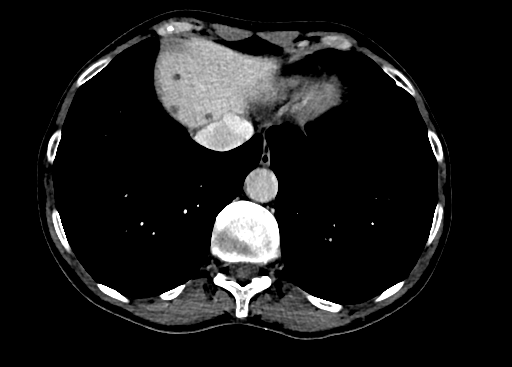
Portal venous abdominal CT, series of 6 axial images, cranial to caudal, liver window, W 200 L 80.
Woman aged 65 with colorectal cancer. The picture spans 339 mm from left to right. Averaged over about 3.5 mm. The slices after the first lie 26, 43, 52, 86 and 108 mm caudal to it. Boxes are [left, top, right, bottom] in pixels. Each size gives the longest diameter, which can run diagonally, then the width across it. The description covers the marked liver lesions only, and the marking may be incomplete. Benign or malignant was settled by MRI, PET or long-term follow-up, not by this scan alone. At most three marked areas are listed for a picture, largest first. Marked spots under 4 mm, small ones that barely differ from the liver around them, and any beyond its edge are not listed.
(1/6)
This slice shows three marked liver lesions. (1) Hypoattenuating lesion, 9 mm, in the liver, near the hepatic dome, subcapsular, with the slice passing through its superior margin, within [168, 104, 180, 116]. (2) 7 mm hypoattenuating lesion in the liver, near the hepatic dome, within [203, 113, 212, 121]. (3) Hypoattenuating lesion, 6 mm, in the liver, near the dome, within [173, 73, 180, 81]. Lesions 2 and 3 are too small to characterize.
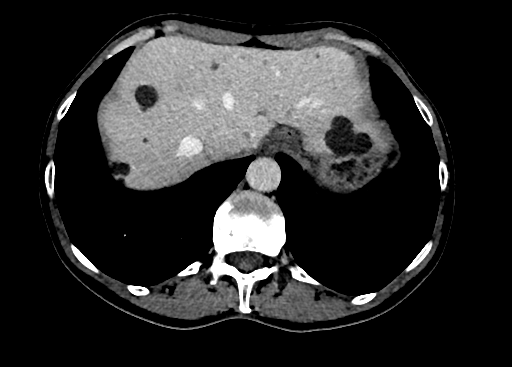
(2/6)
At least five marked liver lesions are seen on this slice. (1) 33 by 27 mm markedly hypoattenuating focal lesion mostly in the left hepatic lobe, within [323, 117, 370, 156]. (2) Markedly hypoattenuating lesion, 18 by 14 mm, about 10 HU, in the liver, within [136, 87, 156, 113]. (3) Oval markedly hypoattenuating lesion, 13 by 8 mm, about -10 HU, in the right hepatic lobe, subcapsular, within [111, 161, 128, 173]. Lesion 1 has about 100 HU lower attenuation than the adjacent liver (0 versus 100 HU). It is well circumscribed.
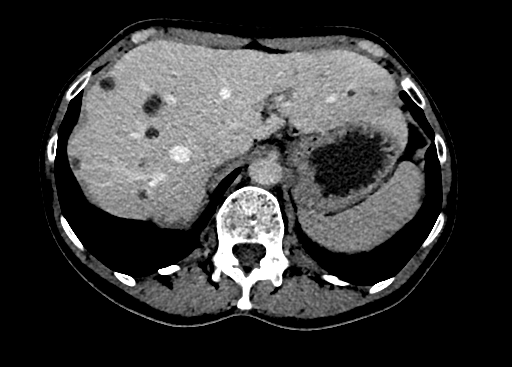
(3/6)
This slice shows at least eight marked liver lesions. (1) 12 by 10 mm markedly hypoattenuating focal lesion in the liver, within [144, 95, 161, 112]. (2) Hypoattenuating focal lesion, 9 mm, in the right lobe, within [145, 126, 158, 138]. (3) Hypoattenuating focal lesion, 9 by 7 mm, in the right lobe, anteriorly, within [100, 78, 113, 88]. Lesion 2 is too small to characterize on this CT alone. Lesion 1 has about 90 HU lower attenuation than the background liver (15 versus 105 HU). It is well defined.
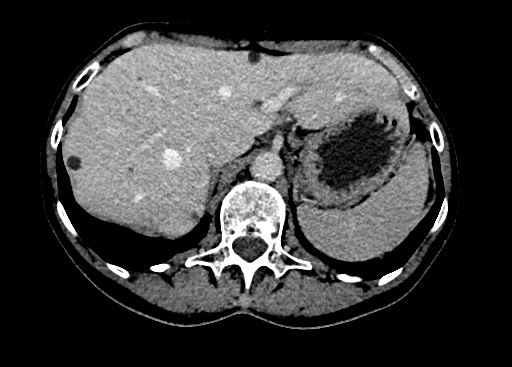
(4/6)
Five marked liver lesions are seen on this slice. (1) Hypoattenuating lesion, 8 mm, in the right hepatic lobe, subcapsular, within [68, 158, 79, 169]. (2) 10 by 7 mm hypoattenuating focal lesion in the liver, subcapsular, with the slice passing through its superior margin, within [186, 211, 199, 222]. (3) 8 mm hypoattenuating lesion in the left hepatic lobe, subcapsular, within [249, 54, 260, 64]. Lesion 3 is too small to characterize.
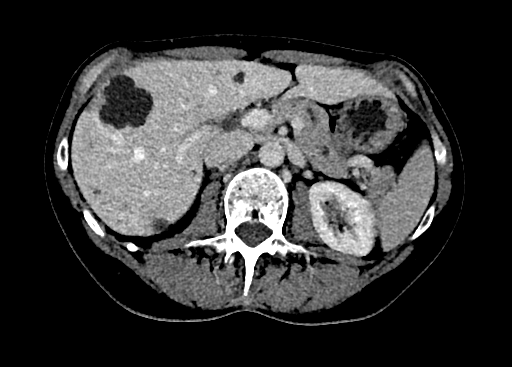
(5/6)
Three marked liver lesions are seen on this slice. (1) Markedly hypoattenuating lesion, 36 by 36 mm, in the right liver lobe, within [102, 74, 153, 125]. (2) 12 by 8 mm oval hypoattenuating lesion in the right hepatic lobe, posteriorly, subcapsular, about 30 HU, with the slice passing through its inferior margin, within [153, 218, 168, 232]. (3) 9 by 7 mm hypoattenuating lesion in the left lobe, within [235, 71, 244, 83]. Lesion 1 measures about 10 HU relative to about 110 HU in the background liver. It is well defined.
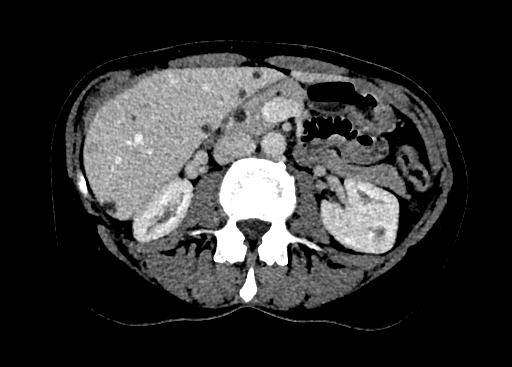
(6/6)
At least four marked liver lesions are seen on this slice. (1) Ovoid hypoattenuating lesion, 11 by 7 mm, in the right liver lobe, posteriorly, subcapsular, within [104, 199, 116, 213]. (2) 6 mm hypoattenuating lesion in the liver, within [202, 124, 210, 133]. (3) 5 mm hypoattenuating lesion in the left liver lobe, within [253, 71, 260, 78]. Lesions 2 and 3 are too small to characterize. Lesion 1 measures about 25 HU relative to about 110 HU in the background liver. It is well defined.
IMPRESSION: Disseminated liver lesions, more than 15 in both lobes. Over all its slices, the largest spans 38 mm transverse, 49 mm anteroposterior and 36 mm craniocaudal, volume about 19 mL.
Outcome: All of them proved benign.